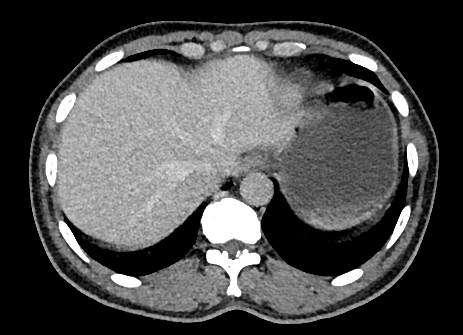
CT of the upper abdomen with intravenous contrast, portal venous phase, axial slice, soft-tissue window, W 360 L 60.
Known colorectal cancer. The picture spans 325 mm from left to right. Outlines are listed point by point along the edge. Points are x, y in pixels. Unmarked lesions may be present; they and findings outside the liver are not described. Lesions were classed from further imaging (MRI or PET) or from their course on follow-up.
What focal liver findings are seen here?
No liver lesion was outlined on this slice.